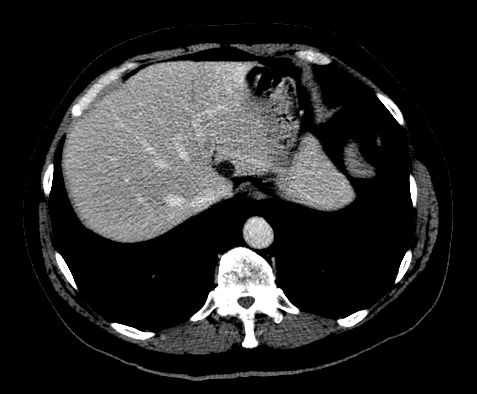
CT of the upper abdomen, portal venous phase, axial, coronal and sagittal views through a lesion, liver window, W 180 L 80.
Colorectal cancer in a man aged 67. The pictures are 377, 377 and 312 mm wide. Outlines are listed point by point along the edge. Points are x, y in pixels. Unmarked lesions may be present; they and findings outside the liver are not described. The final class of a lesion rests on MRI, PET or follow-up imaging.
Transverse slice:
A markedly hypoattenuating focal lesion is seen in the left hepatic lobe; it measures about 15 x 13 mm on this slice. It has about 90 HU lower attenuation than the background liver (0 versus 90 HU). Its margin is well defined. Its edge follows 225,160 230,161 234,166 234,172 231,177 225,177 218,171 219,163.
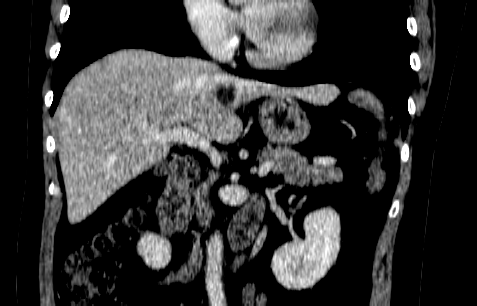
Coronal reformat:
18 x 13 mm. Its edge follows 227,83 233,83 234,98 232,98 229,101 229,103 222,103 222,101 218,98 218,94 220,88 222,86 226,86.
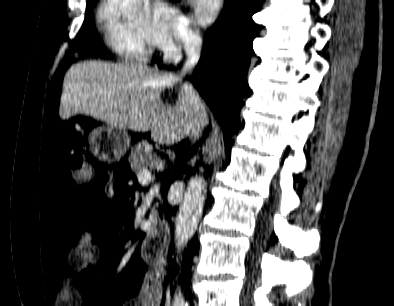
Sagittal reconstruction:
19 x 13 mm. Outline: 172,83 178,83 177,98 173,101 173,103 164,103 164,101 160,98 161,91 163,91 164,88 171,86.
Impression: Over all its slices, the lesion spans 16 mm transverse, 17 mm anteroposterior and 18 mm craniocaudal, volume about 1.7 mL.
Outcome: MRI, PET or follow-up imaging showed it to be benign.